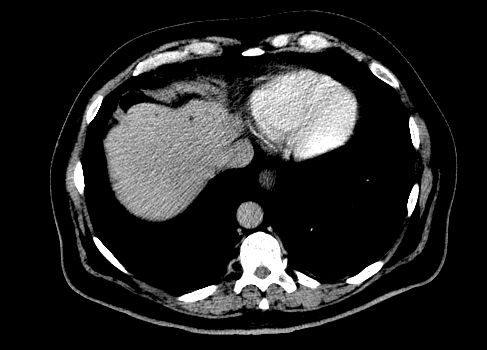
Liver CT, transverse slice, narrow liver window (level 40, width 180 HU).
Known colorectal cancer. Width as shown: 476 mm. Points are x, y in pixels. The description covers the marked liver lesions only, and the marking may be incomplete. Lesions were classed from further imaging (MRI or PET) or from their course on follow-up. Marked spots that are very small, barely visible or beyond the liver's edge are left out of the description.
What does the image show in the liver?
This slice shows at least two marked liver lesions. (1) 7 mm hypoattenuating lesion in the liver, at (191, 118). (2) Hypoattenuating focal lesion, 7 by 5 mm, in the right lobe, anteriorly, at (156, 114).
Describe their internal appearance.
They are too small to characterize on this CT alone.
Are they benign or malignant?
MRI, PET or follow-up imaging showed both to be benign.